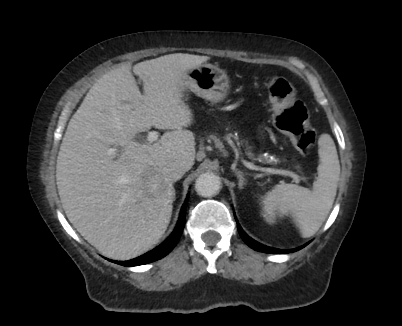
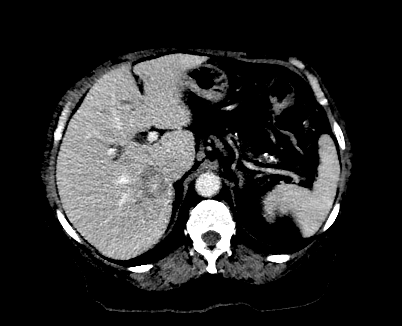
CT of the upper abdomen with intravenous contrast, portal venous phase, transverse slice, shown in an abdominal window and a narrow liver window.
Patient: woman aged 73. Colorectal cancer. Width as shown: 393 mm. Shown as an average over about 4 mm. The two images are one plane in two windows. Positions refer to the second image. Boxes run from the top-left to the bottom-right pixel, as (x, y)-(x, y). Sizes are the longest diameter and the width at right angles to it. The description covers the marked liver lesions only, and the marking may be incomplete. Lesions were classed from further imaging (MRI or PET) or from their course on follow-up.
{"findings": "A heterogeneous mass lesion is seen in the liver; it measures about 3.6 x 2.8 cm on this slice.", "appearance": "Most of it measures between 55 and 80 HU, relative to about 80 HU in the background liver.", "position": "(141, 165)-(170, 198).", "impression": "Heterogeneous mass lesion in the liver, up to 3.6 cm here.", "outcome": "On further imaging or long-term follow-up, it proved benign."}